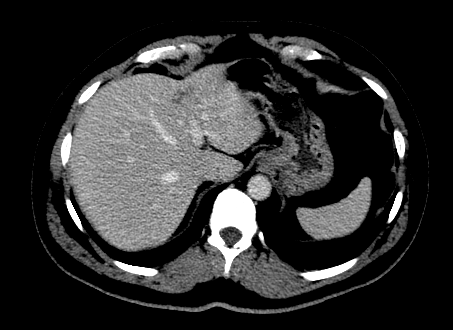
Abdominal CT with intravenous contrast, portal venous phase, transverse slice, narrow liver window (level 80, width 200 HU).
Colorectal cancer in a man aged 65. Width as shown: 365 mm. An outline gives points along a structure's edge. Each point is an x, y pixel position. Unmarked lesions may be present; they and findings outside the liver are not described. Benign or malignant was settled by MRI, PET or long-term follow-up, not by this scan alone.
FINDINGS: Hypoattenuating focal lesion in the liver, about 17 x 9 mm. This slice passes through the superior margin of the lesion. It has about 30 HU lower attenuation than the background liver (60 versus 90 HU). Its outline runs through 179,86 184,89 188,89 189,92 184,96 180,103 174,103 173,99 178,95 177,89.
Impression: Hypoattenuating focal lesion in the liver, up to 17 mm here.
Final class: Benign.